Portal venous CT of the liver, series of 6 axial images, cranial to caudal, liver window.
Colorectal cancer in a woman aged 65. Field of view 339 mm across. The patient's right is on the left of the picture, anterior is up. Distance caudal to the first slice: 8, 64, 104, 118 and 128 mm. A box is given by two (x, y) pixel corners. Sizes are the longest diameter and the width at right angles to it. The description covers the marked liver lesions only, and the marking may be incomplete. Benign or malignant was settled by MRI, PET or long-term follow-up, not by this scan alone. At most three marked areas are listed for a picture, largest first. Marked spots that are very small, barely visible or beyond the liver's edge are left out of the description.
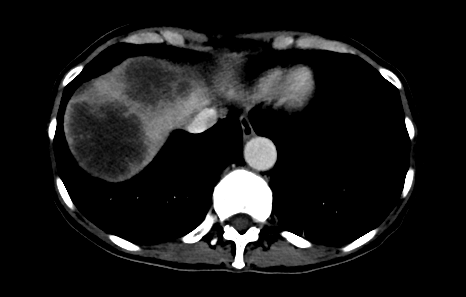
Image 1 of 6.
This slice shows two marked areas that are joined on neighboring slices. (1) Hypoattenuating mass lesion, 6.5 x 5.3 cm, in the right hepatic lobe, extending to the liver capsule, within (69, 104)-(145, 179). (2) Oval hypoattenuating mass, 5.7 x 3.8 cm, about 40 HU, in the liver, extending to the liver capsule, within (122, 58)-(199, 110). Part 1 has about 55 HU lower attenuation than the adjacent liver (25 versus 80 HU). The lesion proved to be malignant.
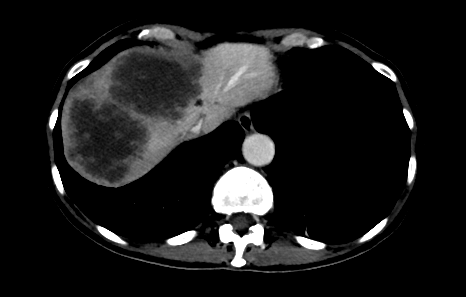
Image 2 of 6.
This slice shows two marked liver lesions. (1) 11.9 x 6.8 cm hypoattenuating mass lesion mostly in the right hepatic lobe, within (70, 46)-(202, 182). (2) 0.6 cm hypoattenuating lesion in the liver, within (194, 99)-(202, 106). Lesion 2 is too small to characterize on this CT alone. Lesion 1's attenuation is about 30 HU; the adjacent liver is about 90 HU. Malignant: lesion 1. Benign: lesion 2.
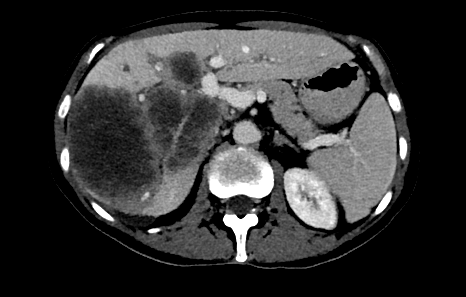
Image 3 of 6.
There is a heterogeneous mass mostly in the right hepatic lobe, measuring about 12.4 x 9.4 cm. Its attenuation varies from about 25 to 60 HU, relative to about 110 HU in the background liver. Its bounding box is (69, 52)-(219, 197). It proved to be malignant.
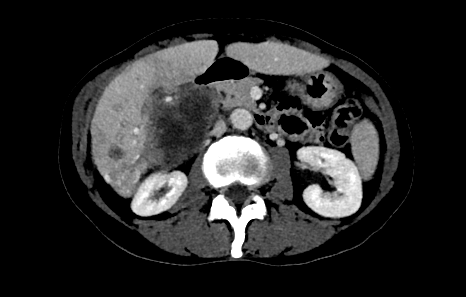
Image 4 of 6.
One marked liver lesion is cut in two separate parts on this slice. (1) Heterogeneous mass lesion, 7.3 x 5.0 cm, in the liver, within (145, 85)-(221, 166). (2) Oval hypoattenuating lesion, 1.2 x 0.8 cm, about 65 HU, in the right hepatic lobe, within (108, 149)-(124, 160). Part 1's attenuation varies from about 25 to 65 HU, relative to about 105 HU in the adjacent liver. The lesion proved malignant.
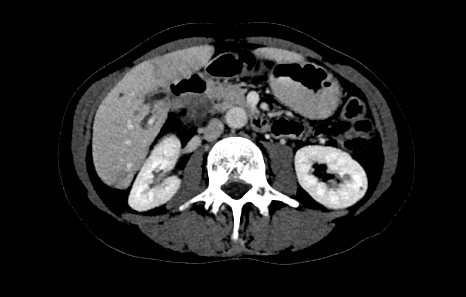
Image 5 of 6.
Two marked liver lesions are seen on this slice. (1) Hypoattenuating lesion, 2.0 x 1.6 cm, in the liver, with the slice passing through its inferior margin, within (185, 96)-(208, 121). (2) 0.5 cm hypoattenuating focal lesion in the right liver lobe, within (118, 92)-(123, 97). Lesion 2 is too small to characterize. Lesion 1's attenuation is about 60 HU; the adjacent liver is about 95 HU. Malignant: lesion 1. Benign: lesion 2.
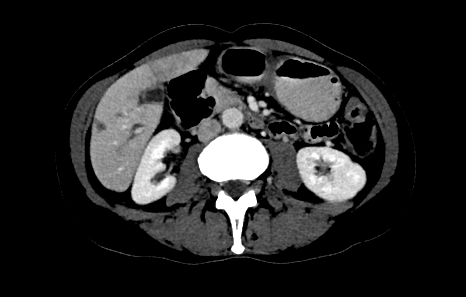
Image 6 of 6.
This slice shows an ovoid hypoattenuating focal lesion of about 1.3 x 0.9 cm in the right hepatic lobe. Its attenuation is about 80 HU; the background liver is about 120 HU. Its bounding box is (93, 118)-(109, 130). It proved to be malignant.
Conclusion: Four marked liver lesions are seen on these slices. Over all slices, the largest is 11.7 x 11.8 x 14.2 cm in extent (transverse x anteroposterior x craniocaudal), about 540 mL.
Outcome: Of these, two were classed as malignant and two as benign.